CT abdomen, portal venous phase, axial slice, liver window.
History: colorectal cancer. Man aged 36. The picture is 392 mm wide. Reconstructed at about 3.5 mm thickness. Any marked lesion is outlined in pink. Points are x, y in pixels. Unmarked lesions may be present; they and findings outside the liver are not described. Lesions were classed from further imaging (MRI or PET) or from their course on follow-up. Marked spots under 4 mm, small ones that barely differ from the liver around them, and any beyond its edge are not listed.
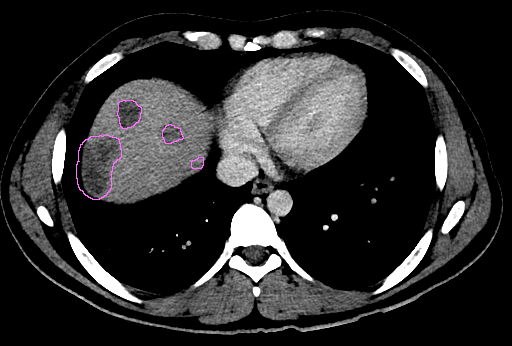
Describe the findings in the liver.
At least three marked liver lesions are seen on this slice.
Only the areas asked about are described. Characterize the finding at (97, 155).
Heterogeneous mass lesion in the right liver lobe, subcapsular, about 50 by 33 mm. It measures mostly 25 to 50 HU, relative to about 75 HU in the background liver. It proved to be malignant.
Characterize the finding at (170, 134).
Hypoattenuating lesion in the right lobe, about 15 by 13 mm. It measures about 50 HU relative to about 80 HU in the background liver. It was classed as malignant.
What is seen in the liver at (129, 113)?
Hypoattenuating lesion in the right hepatic lobe, anteriorly, about 21 by 17 mm. It has about 50 HU lower attenuation than the background liver (35 versus 85 HU). It proved malignant.